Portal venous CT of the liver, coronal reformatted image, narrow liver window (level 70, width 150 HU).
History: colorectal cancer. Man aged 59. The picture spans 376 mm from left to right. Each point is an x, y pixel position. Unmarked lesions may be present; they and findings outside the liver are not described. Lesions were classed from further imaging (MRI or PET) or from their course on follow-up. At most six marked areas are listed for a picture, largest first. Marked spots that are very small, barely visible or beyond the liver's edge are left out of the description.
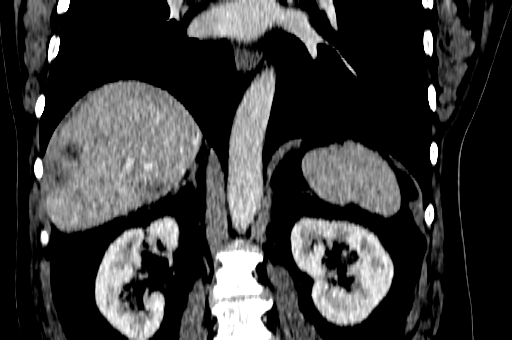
Description: At least three marked liver lesions are seen on this plane. (1) 4.2 x 2.3 cm irregular heterogeneous mass in the right lobe, at (61, 176). (2) Hypoattenuating focal lesion, 1.5 x 0.8 cm, about 55 HU, in the right lobe, with the plane passing through its posterior margin, at (156, 185). (3) 0.7 x 0.4 cm hypoattenuating lesion in the right liver lobe, at (78, 193). Lesion 3 is too small to characterize. Lesion 1's attenuation varies from about 35 to 60 HU, relative to about 80 HU in the background liver.
IMPRESSION: Multiple liver lesions in the right lobe, up to 4.2 cm here.
Outcome: All of them were classed as malignant on MRI, PET or follow-up.